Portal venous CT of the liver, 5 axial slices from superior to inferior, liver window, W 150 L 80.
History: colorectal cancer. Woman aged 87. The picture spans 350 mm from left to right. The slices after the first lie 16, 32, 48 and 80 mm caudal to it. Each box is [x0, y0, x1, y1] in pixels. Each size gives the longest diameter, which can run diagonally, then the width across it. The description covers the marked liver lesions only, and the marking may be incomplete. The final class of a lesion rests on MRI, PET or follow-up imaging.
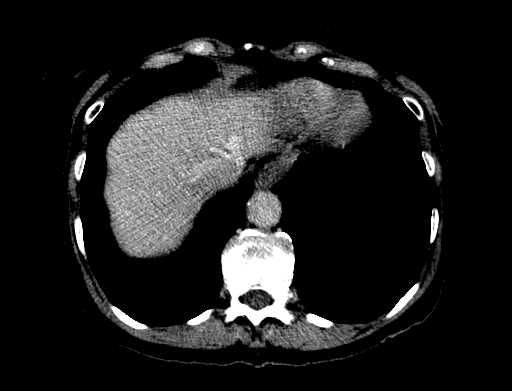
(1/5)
No liver lesion is outlined on this slice. Liver attenuation is about 95 HU.
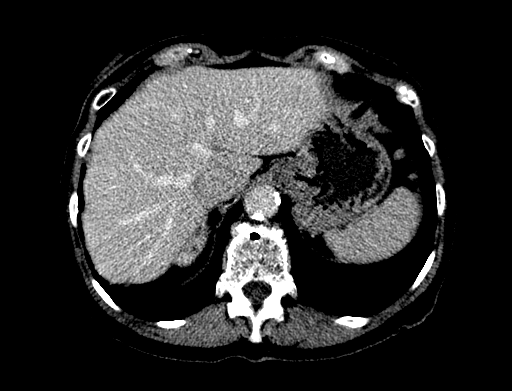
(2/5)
No liver lesion was outlined on this slice. The liver measures about 100 HU.
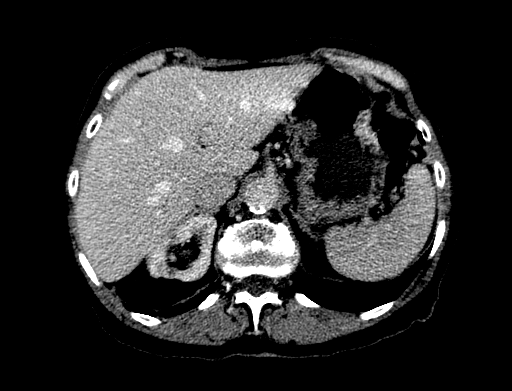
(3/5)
No focal liver lesion is marked on this slice. The liver measures about 100 HU.
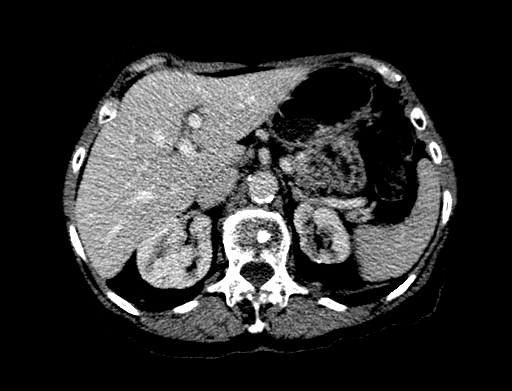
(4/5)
No focal liver lesion is marked on this slice. The liver measures about 100 HU.
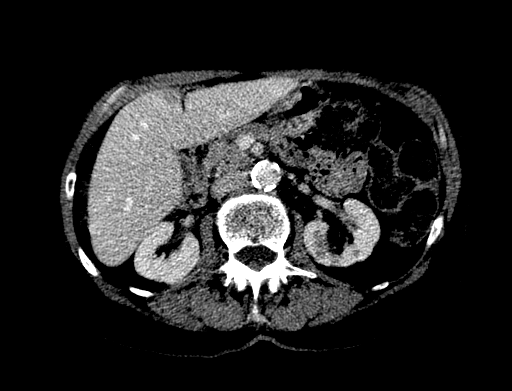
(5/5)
A rounded mildly hypoattenuating lesion is seen in the liver; it measures about 1.1 x 1.0 cm on this slice. Its attenuation is about 85 HU; the background liver is about 100 HU. Location on the image: [163, 89, 178, 103].
Conclusion: The scan shows one marked liver lesion. Across all its slices, it extends 1.2 cm transverse, 1.2 cm anteroposterior and 1.2 cm craniocaudal, with a volume of about 0.71 mL.
Outcome: It proved benign.